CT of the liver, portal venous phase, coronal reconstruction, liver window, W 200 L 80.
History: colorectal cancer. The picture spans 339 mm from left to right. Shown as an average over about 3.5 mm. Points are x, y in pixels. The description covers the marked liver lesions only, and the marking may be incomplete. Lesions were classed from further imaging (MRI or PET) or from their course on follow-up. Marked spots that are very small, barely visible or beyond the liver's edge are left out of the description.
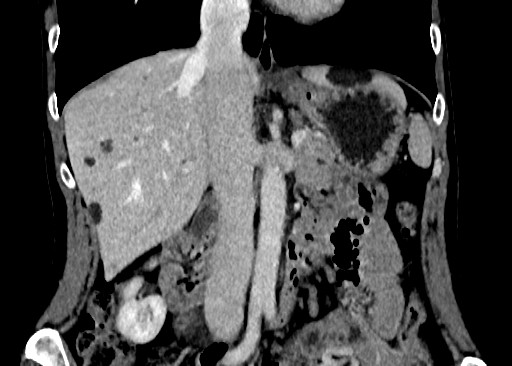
FINDINGS: This plane shows at least five marked liver lesions. (1) 31 by 15 mm markedly hypoattenuating lesion mostly in the left hepatic lobe, subcapsular, at (342, 76). (2) 13 by 8 mm markedly hypoattenuating lesion in the right liver lobe, inferiorly, at (95, 207). (3) Hypoattenuating lesion, 9 mm, in the right liver lobe, with the plane passing through its posterior margin, at (107, 145). (4) 8 by 6 mm hypoattenuating lesion in the right lobe, at (90, 160). (5) 5 mm hypoattenuating lesion in the right lobe, at (145, 75). Lesions 4 and 5 are too small to characterize. Lesion 1 has about 115 HU lower attenuation than the background liver (-5 versus 110 HU).
Impression: Multiple liver lesions, up to 31 mm here. All are hypoattenuating to the liver.
Outcome: MRI, PET or follow-up imaging showed all of them to be benign.